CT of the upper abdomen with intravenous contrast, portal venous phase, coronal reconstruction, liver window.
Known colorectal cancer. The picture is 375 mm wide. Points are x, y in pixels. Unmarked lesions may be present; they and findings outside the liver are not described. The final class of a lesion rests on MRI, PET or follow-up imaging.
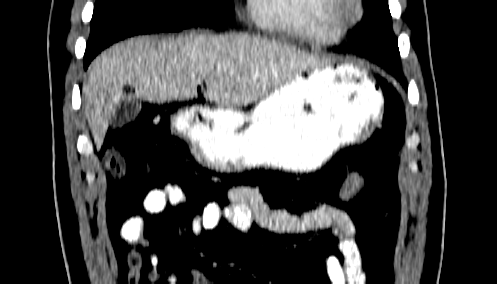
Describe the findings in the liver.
This plane shows a markedly hypoattenuating lesion of about 11 by 6 mm in the right lobe.
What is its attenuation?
It has about 75 HU lower attenuation than the background liver (10 versus 85 HU). It is well circumscribed.
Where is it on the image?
It lies at (126, 88).
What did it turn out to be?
On further imaging or long-term follow-up, it proved benign.